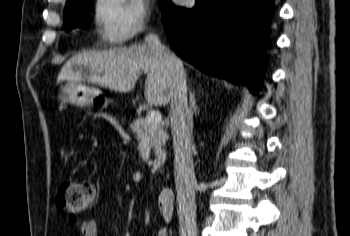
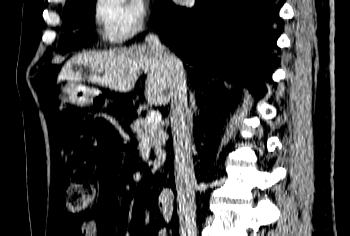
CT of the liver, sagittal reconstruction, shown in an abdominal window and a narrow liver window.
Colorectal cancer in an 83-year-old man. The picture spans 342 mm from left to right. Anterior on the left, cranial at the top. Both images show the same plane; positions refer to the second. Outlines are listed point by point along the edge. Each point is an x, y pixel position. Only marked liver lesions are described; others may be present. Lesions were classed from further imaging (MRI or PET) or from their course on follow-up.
Description: Three marked areas are seen in the liver on this plane. Areas 1 and 3 join outside this plane. (1) Markedly hypoattenuating focal lesion, 24 by 12 mm, in the liver, outline (72, 63) (83, 63) (84, 66) (88, 66) (89, 68) (91, 68) (91, 71) (93, 72) (91, 71) (90, 72) (89, 77) (82, 77) (81, 76) (82, 74) (80, 72) (78, 71) (77, 73) (75, 73) (73, 71) (71, 67). (2) 9 by 5 mm hypoattenuating lesion in the liver, outline (164, 88) (167, 88) (167, 95) (163, 95). (3) Hypoattenuating focal lesion, 5 mm, in the liver, outline (95, 72) (98, 72) (98, 75) (96, 75). Area 1 measures about 10 HU relative to about 70 HU in the background liver. It is well defined.
Summary: Multiple liver lesions, up to 24 mm here. All are hypoattenuating to the liver.
Result of further work-up: All of them proved benign.